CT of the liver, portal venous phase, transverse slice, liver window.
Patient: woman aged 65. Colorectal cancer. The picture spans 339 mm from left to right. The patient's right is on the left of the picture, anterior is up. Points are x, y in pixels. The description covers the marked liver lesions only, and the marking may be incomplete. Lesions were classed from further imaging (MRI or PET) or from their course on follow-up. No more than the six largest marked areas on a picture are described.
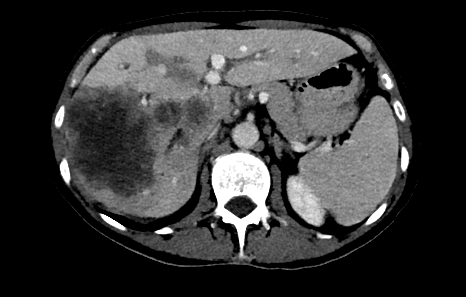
FINDINGS: One marked liver lesion is cut in two separate parts on this slice. (1) 108 by 79 mm heterogeneous mass in the right hepatic lobe, at (113, 145). (2) 27 by 17 mm hypoattenuating lesion in the liver, about 80 HU, at (174, 69). Part 1 measures mostly 20 to 50 HU, relative to about 95 HU in the adjacent liver.
Final classification: Malignant lesion.